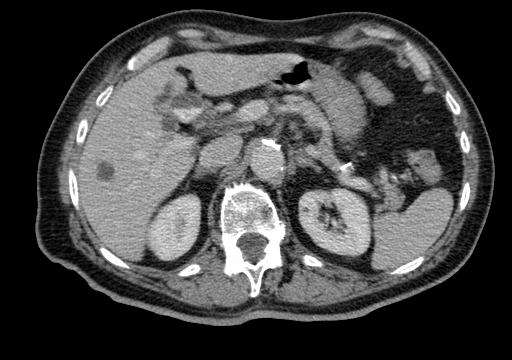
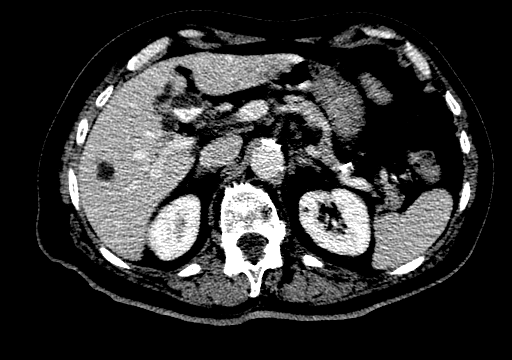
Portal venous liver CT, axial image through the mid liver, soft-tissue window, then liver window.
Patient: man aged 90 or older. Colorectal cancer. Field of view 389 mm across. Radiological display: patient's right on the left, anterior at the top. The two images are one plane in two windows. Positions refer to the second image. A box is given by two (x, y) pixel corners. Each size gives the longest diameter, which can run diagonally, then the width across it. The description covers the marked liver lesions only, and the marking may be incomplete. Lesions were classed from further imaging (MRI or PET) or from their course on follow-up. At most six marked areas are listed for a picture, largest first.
Description: Three focal liver lesions are marked on this slice. (1) 1.6 x 1.2 cm markedly hypoattenuating lesion in the right hepatic lobe, within (98, 162)-(113, 181). (2) 0.7 x 0.5 cm hypoattenuating lesion in the liver, within (191, 147)-(198, 156). (3) Hypoattenuating lesion, 0.6 cm, in the liver, within (166, 84)-(172, 90). Lesions 2 and 3 are too small to characterize on this CT alone. Lesion 1 has about 80 HU lower attenuation than the background liver (10 versus 90 HU). It is well circumscribed.
Conclusion: Multiple liver lesions, up to 1.6 cm here. All are hypoattenuating to the liver.
Final class: All of them proved benign.